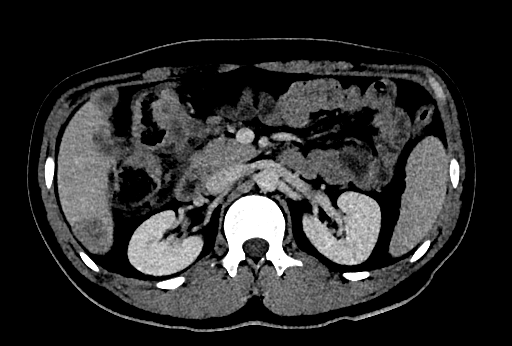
CT abdomen, portal venous phase, transverse slice, liver window, W 200 L 80.
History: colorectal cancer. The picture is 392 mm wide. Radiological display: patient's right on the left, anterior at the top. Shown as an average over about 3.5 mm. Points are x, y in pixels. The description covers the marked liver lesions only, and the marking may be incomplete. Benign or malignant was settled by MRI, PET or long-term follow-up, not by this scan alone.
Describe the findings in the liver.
This slice shows three marked areas in the liver.
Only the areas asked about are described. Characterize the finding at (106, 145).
Oval hypoattenuating lesion in the right lobe, about 2.3 x 1.4 cm. This slice passes through the inferior margin of the lesion. It has about 40 HU lower attenuation than the background liver (40 versus 80 HU). It proved malignant.
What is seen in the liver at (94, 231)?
Ovoid hypoattenuating lesion in the right liver lobe, posteriorly, about 2.6 x 2.0 cm. This slice passes through the inferior margin of the lesion. It has about 25 HU lower attenuation than the background liver (55 versus 80 HU). It was classed as malignant.
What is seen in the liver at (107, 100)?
Hypoattenuating lesion in the right liver lobe, anteriorly, subcapsular, about 1.4 x 1.2 cm. It has about 40 HU lower attenuation than the adjacent liver (30 versus 70 HU). It proved to be malignant.